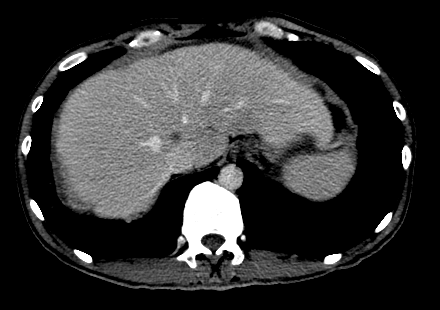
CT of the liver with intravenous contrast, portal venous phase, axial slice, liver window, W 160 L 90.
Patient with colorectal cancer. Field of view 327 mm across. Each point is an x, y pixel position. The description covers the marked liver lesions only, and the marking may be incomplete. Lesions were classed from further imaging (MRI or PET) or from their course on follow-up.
An ovoid hypoattenuating focal lesion is seen in the liver; it measures about 1.0 x 0.7 cm on this slice. Its attenuation is about 55 HU; the background liver is about 95 HU. Position: (175, 135). On further imaging or long-term follow-up, it proved malignant.